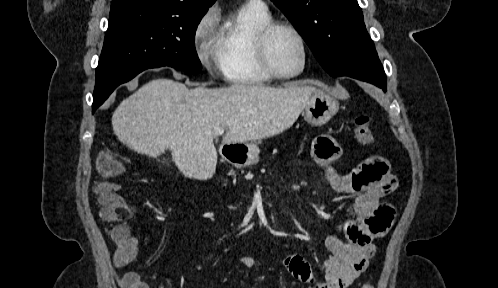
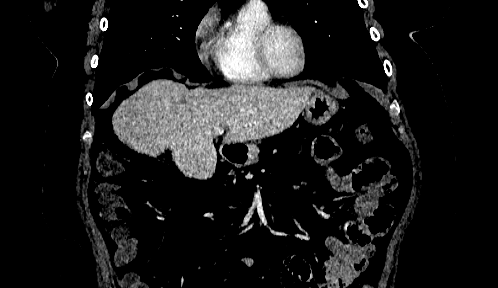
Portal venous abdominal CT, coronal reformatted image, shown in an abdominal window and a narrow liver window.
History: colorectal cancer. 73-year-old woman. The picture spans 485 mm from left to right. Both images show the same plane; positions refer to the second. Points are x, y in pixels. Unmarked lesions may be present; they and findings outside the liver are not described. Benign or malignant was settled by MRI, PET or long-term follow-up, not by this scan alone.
A hypoattenuating lesion is seen in the liver; it measures about 0.7 x 0.3 cm on this plane. It is too small to characterize. Position: (182, 101). MRI, PET or follow-up imaging showed it to be benign.